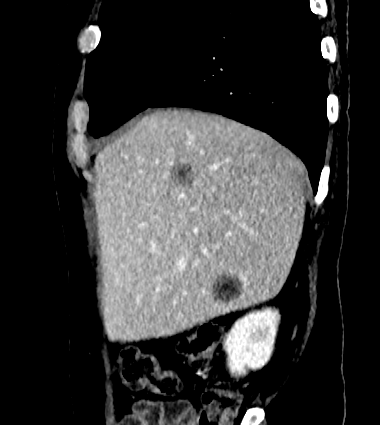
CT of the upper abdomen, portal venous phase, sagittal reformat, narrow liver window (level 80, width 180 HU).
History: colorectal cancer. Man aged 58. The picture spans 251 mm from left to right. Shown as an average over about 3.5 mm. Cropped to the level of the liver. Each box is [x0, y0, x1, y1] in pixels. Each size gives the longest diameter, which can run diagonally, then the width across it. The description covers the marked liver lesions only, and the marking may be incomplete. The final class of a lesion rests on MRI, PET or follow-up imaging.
FINDINGS: This plane shows two marked liver lesions. (1) Rounded heterogeneous lesion, 23 x 20 mm, in the right lobe, within [209, 274, 242, 301]. (2) Oval hypoattenuating focal lesion, 20 x 15 mm, in the right hepatic lobe, within [170, 164, 194, 186]. Most of lesion 1 measures between 25 and 55 HU, relative to about 105 HU in the background liver.
IMPRESSION: Two liver lesions in the right lobe, the larger 23 mm on this plane.
Result of further work-up: Both proved malignant.